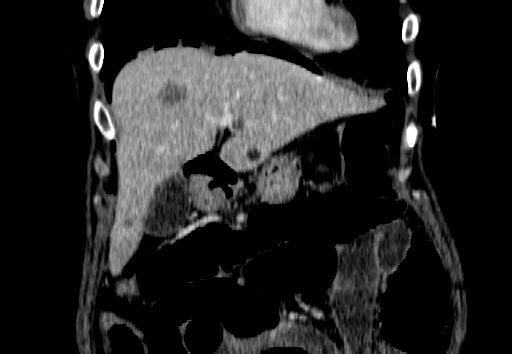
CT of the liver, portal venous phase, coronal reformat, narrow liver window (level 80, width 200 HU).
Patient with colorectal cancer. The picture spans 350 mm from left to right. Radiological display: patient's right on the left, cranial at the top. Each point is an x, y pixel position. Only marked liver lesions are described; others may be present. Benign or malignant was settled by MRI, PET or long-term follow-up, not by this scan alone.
{"findings": "Three focal liver lesions are marked on this plane. (1) 18 x 16 mm hypoattenuating focal lesion in the liver, with the plane passing through its anterior margin, at (174, 92). (2) 10 x 7 mm ovoid hypoattenuating lesion in the left hepatic lobe, about 20 HU, at (253, 153). (3) Hypoattenuating lesion, 7 x 5 mm, in the right lobe, at (128, 222). Lesion 3 is under 1 cm, too small to characterize on CT.", "appearance": "Lesion 1 has about 40 HU lower attenuation than the background liver (60 versus 100 HU).", "impression": "Three liver lesions in both lobes, the largest 18 mm on this plane. All are hypoattenuating to the liver.", "outcome": "All of them were malignant."}